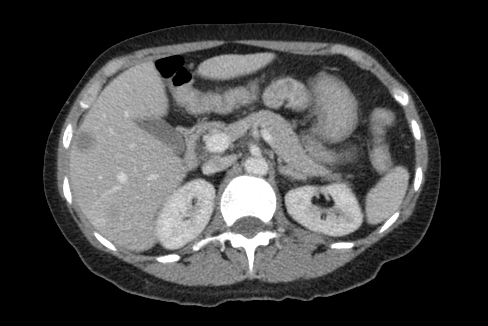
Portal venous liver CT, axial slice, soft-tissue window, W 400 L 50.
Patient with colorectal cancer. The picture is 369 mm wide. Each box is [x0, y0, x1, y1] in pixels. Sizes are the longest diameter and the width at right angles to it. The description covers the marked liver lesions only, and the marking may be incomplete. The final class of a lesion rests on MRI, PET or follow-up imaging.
Findings: This slice shows two marked liver lesions. (1) Round hypoattenuating lesion, 18 x 16 mm, in the right liver lobe, within [75, 130, 96, 153]. (2) 11 x 10 mm rounded hypoattenuating lesion in the right lobe, posteriorly, with the slice passing through its superior margin, within [107, 206, 119, 219]. Lesion 1 has about 45 HU lower attenuation than the background liver (60 versus 105 HU).
Conclusion: Two liver lesions in the right lobe, the larger 18 mm on this slice.
Outcome: On further imaging or long-term follow-up, both proved malignant.